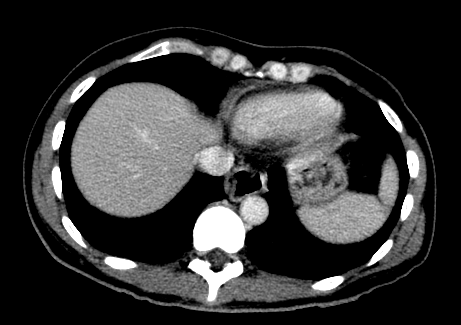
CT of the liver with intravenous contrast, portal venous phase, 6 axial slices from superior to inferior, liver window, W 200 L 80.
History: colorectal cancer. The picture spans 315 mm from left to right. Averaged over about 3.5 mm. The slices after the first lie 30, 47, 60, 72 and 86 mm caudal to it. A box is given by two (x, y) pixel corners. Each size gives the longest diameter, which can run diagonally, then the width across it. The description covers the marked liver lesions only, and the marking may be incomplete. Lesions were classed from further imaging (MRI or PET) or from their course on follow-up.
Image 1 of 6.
No liver lesion was outlined on this slice. The liver measures about 100 HU.
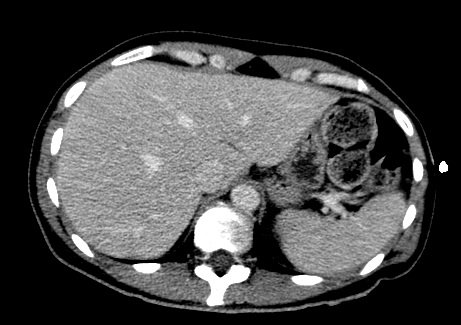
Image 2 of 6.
No focal lesion was marked in the liver shown. The liver measures about 105 HU.
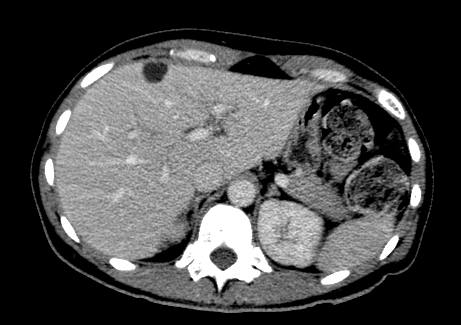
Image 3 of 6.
There is a rounded hypoattenuating lesion in the liver, measuring about 20 by 17 mm. It has about 90 HU lower attenuation than the background liver (15 versus 105 HU). It is well defined. Position: (140, 59)-(169, 83).
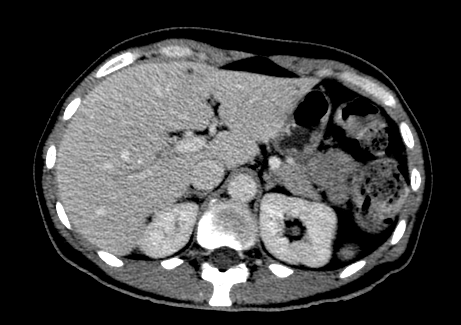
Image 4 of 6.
This slice shows a hypoattenuating lesion of about 7 by 5 mm in the left liver lobe. It is too small to characterize. Its bounding box is (186, 68)-(196, 75).
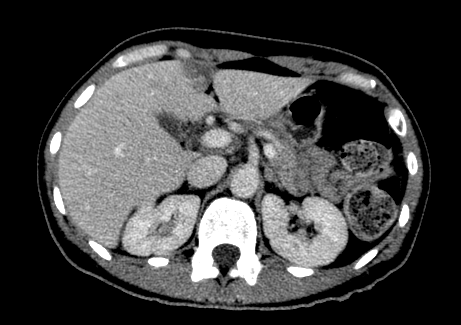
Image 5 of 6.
An oval heterogeneous lesion is seen in the left hepatic lobe; it measures about 24 by 17 mm on this slice. Most of it measures between 45 and 70 HU, relative to about 105 HU in the background liver. Its bounding box is (183, 59)-(213, 89).
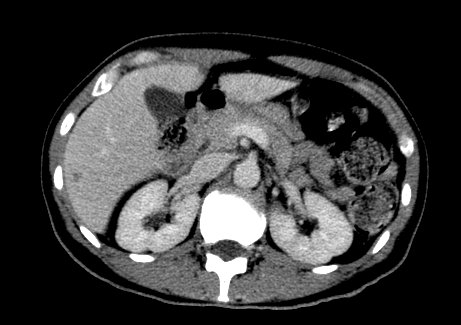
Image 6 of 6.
A hypoattenuating lesion is seen in the right liver lobe, in its inferior part; it measures about 8 mm on this slice. It is under 1 cm, too small to characterize on CT. Location on the image: (71, 171)-(82, 182).
IMPRESSION: Four marked liver lesions are seen on these slices in both lobes. Over all its slices, the largest spans 23 mm transverse, 23 mm anteroposterior and 18 mm craniocaudal, volume about 3 mL.
Outcome: On further imaging or long-term follow-up, all of them proved benign.